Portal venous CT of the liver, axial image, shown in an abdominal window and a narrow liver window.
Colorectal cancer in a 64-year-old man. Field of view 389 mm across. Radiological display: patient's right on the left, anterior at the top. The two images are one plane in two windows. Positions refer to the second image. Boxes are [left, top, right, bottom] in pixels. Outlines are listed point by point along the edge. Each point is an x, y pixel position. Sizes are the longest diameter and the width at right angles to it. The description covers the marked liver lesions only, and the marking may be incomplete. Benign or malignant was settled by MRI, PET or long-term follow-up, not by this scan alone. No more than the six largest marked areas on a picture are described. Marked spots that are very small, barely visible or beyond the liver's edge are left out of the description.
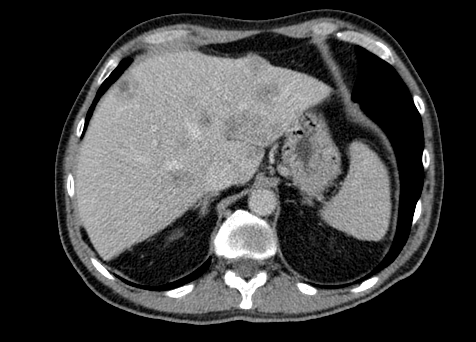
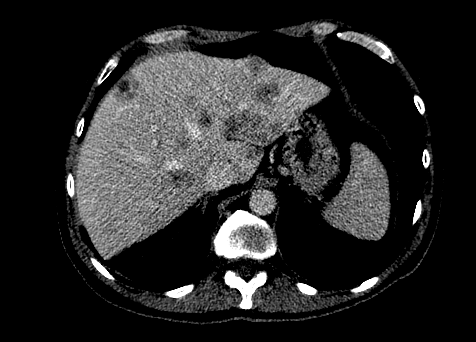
FINDINGS: At least seven marked areas are seen in the liver on this slice. Areas 2 and 4 join outside this slice. (1) 42 x 30 mm irregular hypoattenuating mass mostly in the left hepatic lobe, outline 242,114 249,115 258,122 256,128 257,133 267,134 266,142 258,143 261,145 262,151 257,157 247,157 246,142 242,140 243,137 241,135 229,136 224,133 224,121 226,118 230,115 239,116. (2) Hypoattenuating lesion, 20 x 18 mm, about 75 HU, in the left lobe, within [255, 82, 278, 103]. (3) Heterogeneous focal lesion, 18 x 17 mm, mostly 40 to 90 HU, in the right liver lobe, subcapsular, within [116, 79, 136, 100]. (4) Hypoattenuating lesion, 19 x 15 mm, about 80 HU, in the left lobe, subcapsular, within [246, 57, 265, 78]. (5) Ovoid hypoattenuating focal lesion, 18 x 13 mm, about 70 HU, in the liver, within [171, 170, 190, 186]. (6) Hypoattenuating lesion, 14 x 10 mm, about 65 HU, in the liver, within [199, 110, 211, 126]. Area 1 measures about 75 HU relative to about 100 HU in the background liver.
Summary: Multiple liver lesions in both lobes, up to 42 mm here.
Outcome: MRI, PET or follow-up imaging showed all of them to be benign.